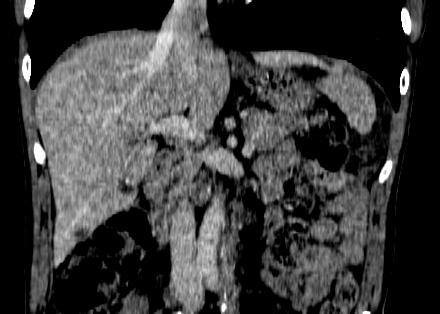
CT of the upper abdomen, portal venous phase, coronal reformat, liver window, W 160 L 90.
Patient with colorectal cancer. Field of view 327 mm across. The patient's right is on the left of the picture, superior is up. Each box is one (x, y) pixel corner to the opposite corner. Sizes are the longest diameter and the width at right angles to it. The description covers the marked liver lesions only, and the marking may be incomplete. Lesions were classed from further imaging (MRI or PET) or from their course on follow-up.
- Findings: Two marked liver lesions are seen on this plane. (1) Hypoattenuating focal lesion, 1.5 x 1.2 cm, in the right lobe, within (117, 177) to (134, 193). (2) 1.0 x 0.9 cm hypoattenuating lesion in the right lobe, about 45 HU, within (74, 228) to (88, 238).
- Appearance: Lesion 1's attenuation is about 40 HU; the background liver is about 90 HU.
- Impression: Two liver lesions in the right lobe, the larger 1.5 cm on this plane.
- Outcome: Both proved malignant.